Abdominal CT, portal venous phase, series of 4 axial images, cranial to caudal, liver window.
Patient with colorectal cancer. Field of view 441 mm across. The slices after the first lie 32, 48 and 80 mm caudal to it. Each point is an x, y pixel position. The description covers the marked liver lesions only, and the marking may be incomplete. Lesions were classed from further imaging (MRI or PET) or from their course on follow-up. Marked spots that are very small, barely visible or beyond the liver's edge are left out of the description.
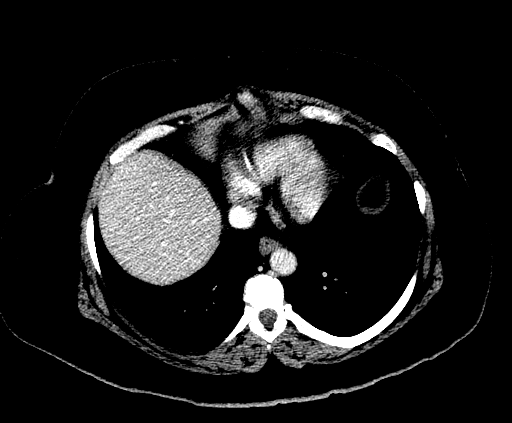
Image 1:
No focal lesion was marked in the liver shown. Liver attenuation is about 85 HU.
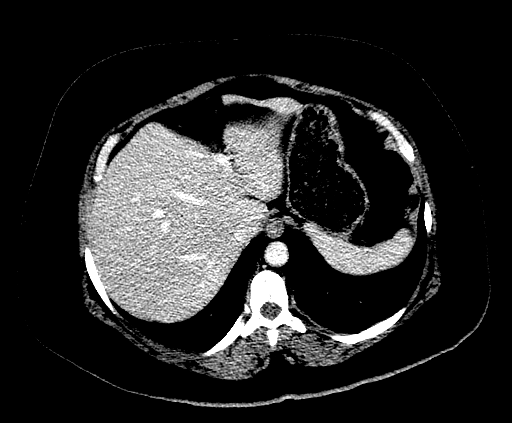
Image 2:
No focal lesion was marked in the liver shown. Liver attenuation is about 85 HU.
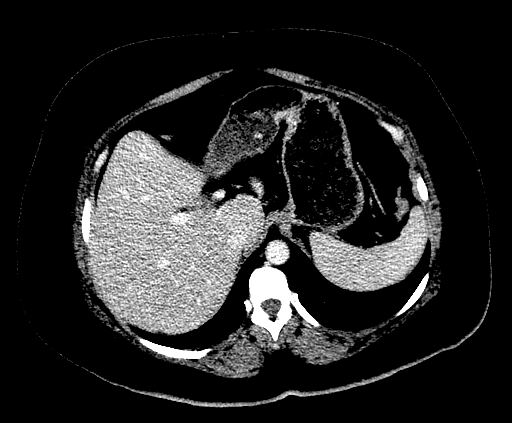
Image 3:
No focal liver lesion is marked on this slice. Liver attenuation is about 80 HU.
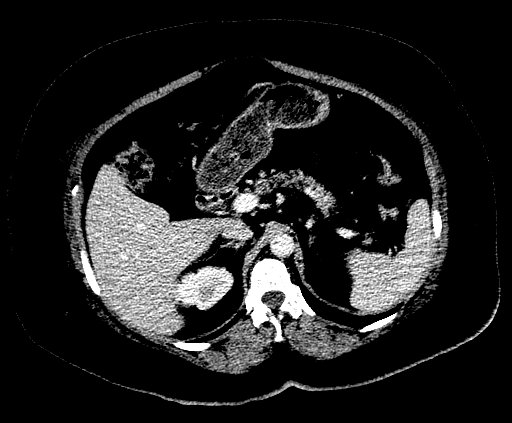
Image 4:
No liver lesion is outlined on this slice. The liver measures about 80 HU.
IMPRESSION: No liver lesion was marked on any slice.